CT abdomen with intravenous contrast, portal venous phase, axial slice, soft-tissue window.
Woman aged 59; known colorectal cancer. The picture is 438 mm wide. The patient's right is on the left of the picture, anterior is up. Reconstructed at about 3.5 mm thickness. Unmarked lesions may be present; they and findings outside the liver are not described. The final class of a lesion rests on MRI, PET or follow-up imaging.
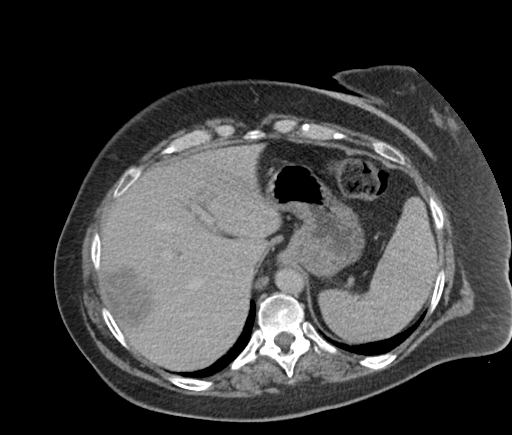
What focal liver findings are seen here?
This slice shows a hypoattenuating lesion of about 56 by 43 mm in the right hepatic lobe.
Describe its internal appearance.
Its attenuation is about 50 HU; the background liver is about 85 HU.
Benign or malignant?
On further imaging or long-term follow-up, it proved benign.